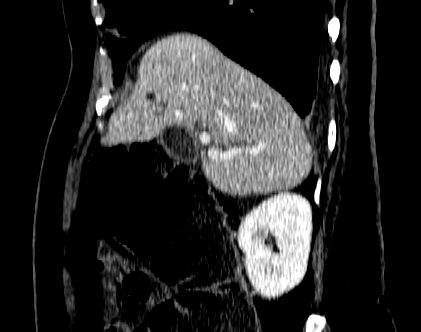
Abdominal CT, portal venous phase, sagittal reformatted image, narrow liver window (level 90, width 180 HU).
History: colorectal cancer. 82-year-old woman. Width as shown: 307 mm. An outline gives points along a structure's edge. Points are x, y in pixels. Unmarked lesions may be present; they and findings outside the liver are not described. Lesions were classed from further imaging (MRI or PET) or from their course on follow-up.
{"findings": "A hypoattenuating lesion is seen in the liver; it measures about 9 x 7 mm on this plane.", "appearance": "It is too small to characterize.", "position": "Its outline runs through 145,93 155,93 154,101 149,101 149,99 146,98.", "impression": "Hypoattenuating lesion in the liver, 9 mm on this plane.", "outcome": "On further imaging or long-term follow-up, it proved benign."}